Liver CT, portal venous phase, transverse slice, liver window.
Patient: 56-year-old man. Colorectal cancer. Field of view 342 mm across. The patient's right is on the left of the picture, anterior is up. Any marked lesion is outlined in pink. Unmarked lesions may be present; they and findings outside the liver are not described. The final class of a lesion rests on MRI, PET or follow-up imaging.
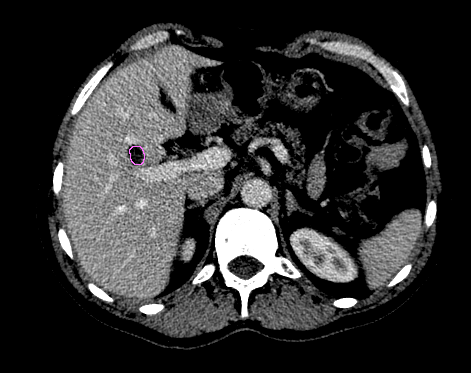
Liver: This slice shows an oval markedly hypoattenuating focal lesion of about 13 by 10 mm in the right liver lobe. It measures about 10 HU relative to about 100 HU in the background liver. It is well circumscribed.
Conclusion: Oval markedly hypoattenuating focal lesion of 13 mm in the right liver lobe.
Final classification: It proved benign.